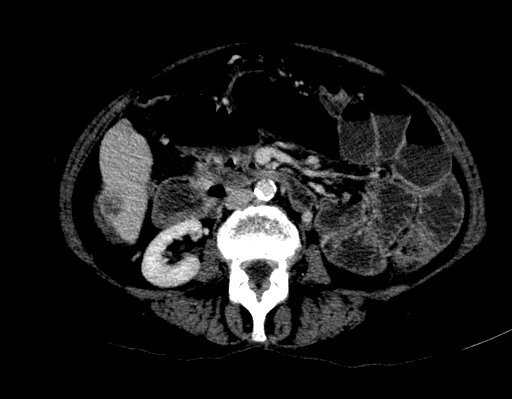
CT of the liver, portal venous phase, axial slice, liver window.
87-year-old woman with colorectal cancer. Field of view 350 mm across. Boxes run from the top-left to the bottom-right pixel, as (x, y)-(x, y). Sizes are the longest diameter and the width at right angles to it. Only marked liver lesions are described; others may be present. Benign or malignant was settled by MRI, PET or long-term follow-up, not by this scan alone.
Round hypoattenuating focal lesion in the right liver lobe, about 1.6 x 1.4 cm. This is a slice through the inferior margin of the lesion. It has about 45 HU lower attenuation than the background liver (50 versus 95 HU). Position: (104, 195)-(123, 217). It proved malignant.